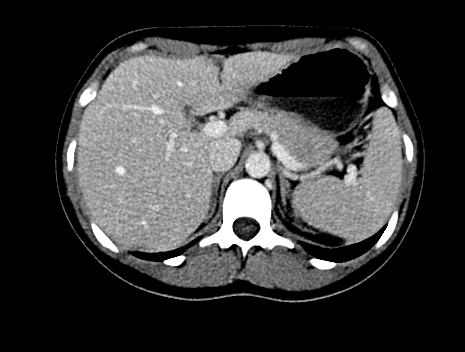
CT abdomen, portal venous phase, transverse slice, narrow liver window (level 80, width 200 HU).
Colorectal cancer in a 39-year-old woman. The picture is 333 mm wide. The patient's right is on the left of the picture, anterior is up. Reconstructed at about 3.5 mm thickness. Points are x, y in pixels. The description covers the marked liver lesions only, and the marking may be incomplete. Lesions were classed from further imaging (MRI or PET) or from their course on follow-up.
Findings: There is a hypoattenuating lesion in the left hepatic lobe, measuring about 11 by 6 mm. Location on the image: (216, 60).
Conclusion: Hypoattenuating lesion in the left hepatic lobe, 11 mm on this slice.
Final classification: It proved benign.